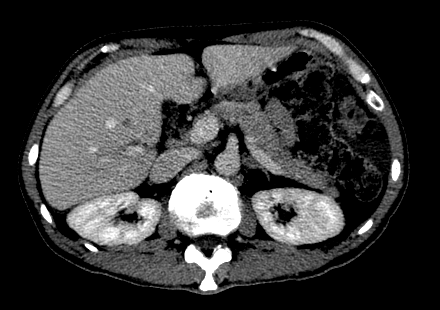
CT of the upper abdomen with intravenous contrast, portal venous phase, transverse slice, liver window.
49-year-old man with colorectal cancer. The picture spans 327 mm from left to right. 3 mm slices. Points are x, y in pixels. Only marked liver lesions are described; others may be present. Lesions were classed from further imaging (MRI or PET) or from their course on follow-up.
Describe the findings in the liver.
There is a hypoattenuating focal lesion in the right lobe, measuring about 7 by 5 mm.
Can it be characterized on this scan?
It is too small to characterize on this CT alone.
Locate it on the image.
Location on the image: (125, 123).
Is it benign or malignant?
MRI, PET or follow-up imaging showed it to be malignant.